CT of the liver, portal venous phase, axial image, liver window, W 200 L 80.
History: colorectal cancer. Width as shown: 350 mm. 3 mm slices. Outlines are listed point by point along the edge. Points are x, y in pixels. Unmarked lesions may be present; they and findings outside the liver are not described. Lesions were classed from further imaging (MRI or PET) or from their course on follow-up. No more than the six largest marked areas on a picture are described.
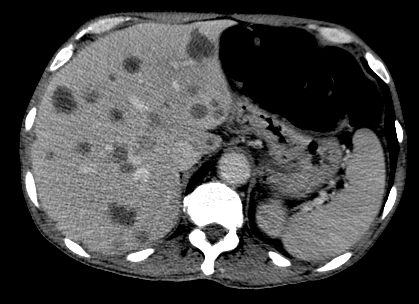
Description: Numerous liver lesions are marked on this slice. (1) Rounded hypoattenuating lesion, 27 by 26 mm, in the left hepatic lobe, outline 195,30 197,30 200,34 213,43 216,49 212,56 208,58 204,58 199,61 192,58 186,50 186,46 191,38 192,32. (2) 25 by 21 mm hypoattenuating lesion in the right hepatic lobe, outline 60,87 69,89 72,92 77,103 76,110 69,114 57,111 53,105 52,96 54,91. (3) Ovoid hypoattenuating focal lesion, 26 by 19 mm, in the right hepatic lobe, outline 113,203 124,205 131,209 135,213 135,222 129,226 111,222 108,215 108,210 109,206. (4) Hypoattenuating focal lesion, 24 by 12 mm, in the right hepatic lobe, with the slice passing through its inferior margin, outline 118,147 123,147 127,151 127,161 133,167 133,170 129,173 123,173 120,169 120,165 114,159 113,156 114,151. (5) 14 by 13 mm round hypoattenuating lesion in the liver, outline 129,58 138,59 141,62 139,69 133,73 130,73 124,66 125,61. (6) Hypoattenuating focal lesion, 14 by 12 mm, in the left hepatic lobe, outline 197,104 204,106 207,110 206,115 202,118 196,118 191,113 192,108. Lesion 1's attenuation is about 35 HU; the background liver is about 90 HU.
IMPRESSION: Multiple liver lesions in both lobes, up to 27 mm here. All are hypoattenuating to the liver.
Outcome: MRI, PET or follow-up imaging showed all of them to be malignant.